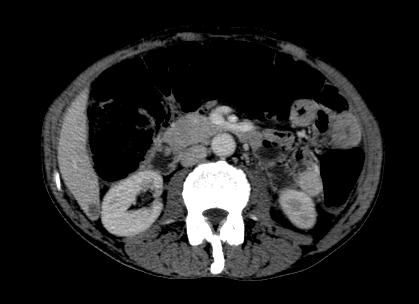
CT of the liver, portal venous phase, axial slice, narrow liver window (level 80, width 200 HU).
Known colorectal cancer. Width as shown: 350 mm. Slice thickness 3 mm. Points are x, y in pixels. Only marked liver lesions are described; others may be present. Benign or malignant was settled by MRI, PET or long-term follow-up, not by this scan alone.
A hypoattenuating lesion is seen in the right lobe; it measures about 10 x 8 mm on this slice. It lies at (93, 208). It proved to be malignant.